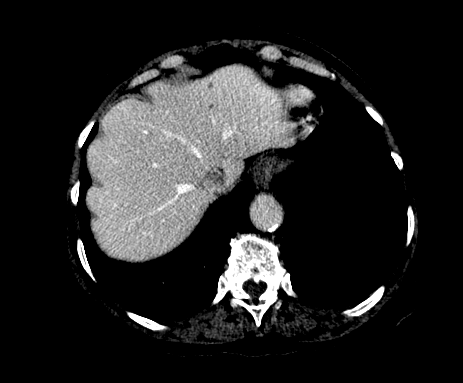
Portal venous abdominal CT, 4 axial slices from superior to inferior, liver window.
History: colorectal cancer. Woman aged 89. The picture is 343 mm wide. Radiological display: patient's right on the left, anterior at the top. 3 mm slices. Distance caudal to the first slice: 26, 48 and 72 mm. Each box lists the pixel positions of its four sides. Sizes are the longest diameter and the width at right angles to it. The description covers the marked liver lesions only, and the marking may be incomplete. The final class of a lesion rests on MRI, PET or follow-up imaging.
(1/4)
Two focal liver lesions are marked on this slice. (1) Hypoattenuating lesion, 0.8 x 0.4 cm, in the liver, within left=207, top=102, right=214, bottom=111. (2) Hypoattenuating focal lesion, 0.6 x 0.4 cm, in the left hepatic lobe, within left=207, top=82, right=213, bottom=88. They are too small to characterize.
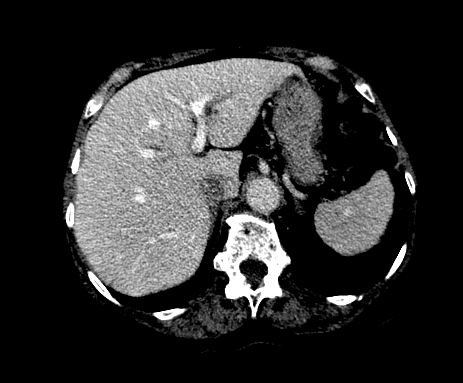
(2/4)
A hypoattenuating lesion is seen in the liver; it measures about 0.5 cm on this slice. It is too small to characterize on this CT alone. Position: left=213, top=109, right=219, bottom=114.
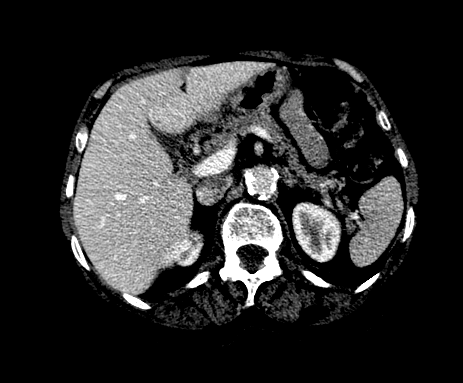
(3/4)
There is a hypoattenuating lesion in the liver, measuring about 0.4 cm. It is too small to characterize. Location on the image: left=155, top=120, right=160, bottom=123.
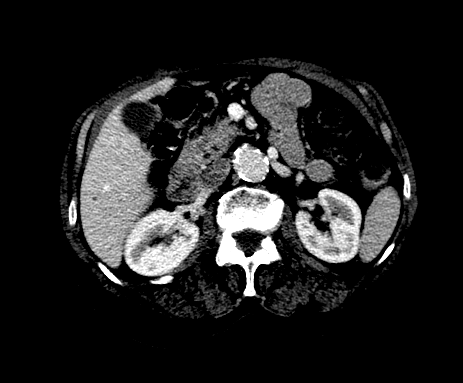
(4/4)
A hypoattenuating lesion is seen in the right lobe; it measures about 0.5 cm on this slice. It is too small to characterize on this CT alone. Position: left=91, top=196, right=97, bottom=201.
IMPRESSION: These slices show five marked liver lesions in both lobes.
Outcome: All of them were classed as benign on MRI, PET or follow-up.